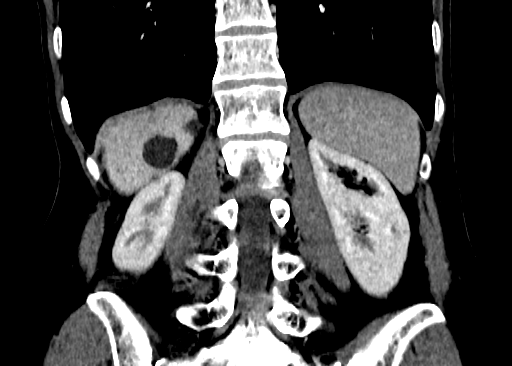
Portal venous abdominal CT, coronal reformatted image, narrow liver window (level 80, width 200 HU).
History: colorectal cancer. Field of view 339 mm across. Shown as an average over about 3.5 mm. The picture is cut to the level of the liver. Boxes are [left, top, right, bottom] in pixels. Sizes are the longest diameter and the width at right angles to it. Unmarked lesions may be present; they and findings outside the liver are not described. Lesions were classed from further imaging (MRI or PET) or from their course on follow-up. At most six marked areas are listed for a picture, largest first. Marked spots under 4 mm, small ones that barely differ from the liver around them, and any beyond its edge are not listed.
Liver: This plane shows at least two marked liver lesions. (1) Round markedly hypoattenuating lesion, 2.6 x 2.5 cm, in the right hepatic lobe, within [144, 132, 177, 168]. (2) Rounded markedly hypoattenuating lesion, 1.1 x 1.0 cm, about 10 HU, in the liver, subcapsular, within [185, 118, 200, 133]. Lesion 1 measures about 10 HU relative to about 105 HU in the background liver. It is well defined.
Conclusion: Multiple liver lesions, up to 2.6 cm here.
Outcome: MRI, PET or follow-up imaging showed both to be benign.